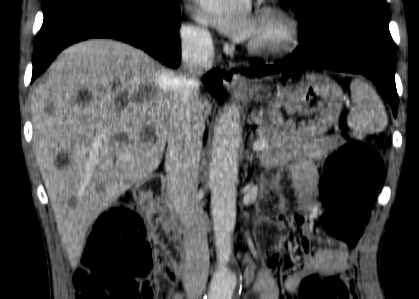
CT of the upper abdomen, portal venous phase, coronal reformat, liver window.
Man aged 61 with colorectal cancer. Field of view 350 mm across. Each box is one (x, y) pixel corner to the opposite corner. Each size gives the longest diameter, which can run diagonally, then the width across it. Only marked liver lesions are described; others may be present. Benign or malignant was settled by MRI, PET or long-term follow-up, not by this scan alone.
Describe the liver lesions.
This plane shows eight marked liver lesions.
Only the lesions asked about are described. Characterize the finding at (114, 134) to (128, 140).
Hypoattenuating focal lesion in the right lobe, about 1.3 x 0.7 cm. It has about 45 HU lower attenuation than the background liver (45 versus 90 HU). It proved malignant.
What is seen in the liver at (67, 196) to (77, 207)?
Rounded hypoattenuating focal lesion in the right liver lobe, about 1.0 x 1.0 cm. It has about 35 HU lower attenuation than the background liver (55 versus 90 HU). It proved malignant.
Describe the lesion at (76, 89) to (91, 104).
Round hypoattenuating lesion in the right liver lobe, about 1.4 x 1.4 cm. It has about 50 HU lower attenuation than the background liver (35 versus 85 HU). It proved malignant.